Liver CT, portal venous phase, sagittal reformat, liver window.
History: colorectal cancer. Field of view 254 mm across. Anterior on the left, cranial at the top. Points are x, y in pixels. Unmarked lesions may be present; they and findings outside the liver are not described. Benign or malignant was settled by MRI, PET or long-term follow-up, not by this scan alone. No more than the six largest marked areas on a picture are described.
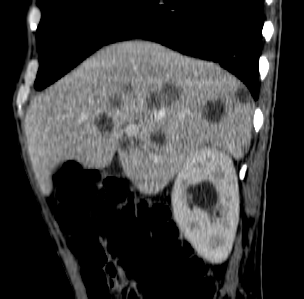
Findings: Eight marked areas are seen in the liver on this plane. Some of them are parts of one outlined lesion. (1) Hypoattenuating mass, 3.2 x 2.3 cm, in the right liver lobe, at (165, 94). (2) 2.1 x 2.0 cm rounded hypoattenuating lesion in the right hepatic lobe, about 25 HU, at (214, 109). (3) Hypoattenuating lesion, 1.8 x 1.5 cm, about 35 HU, in the right lobe, at (104, 122). (4) 1.5 x 1.2 cm hypoattenuating focal lesion in the right liver lobe, about 30 HU, at (158, 137). (5) 1.5 x 1.2 cm hypoattenuating focal lesion in the right hepatic lobe, subcapsular, about 25 HU, at (242, 94). (6) Hypoattenuating lesion, 1.0 x 0.8 cm, in the right liver lobe, at (115, 100). Area 1 has about 40 HU lower attenuation than the background liver (50 versus 90 HU).
Summary: Multiple liver lesions in the right lobe, up to 3.2 cm here. All are hypoattenuating to the liver.
Outcome: All of them were malignant.